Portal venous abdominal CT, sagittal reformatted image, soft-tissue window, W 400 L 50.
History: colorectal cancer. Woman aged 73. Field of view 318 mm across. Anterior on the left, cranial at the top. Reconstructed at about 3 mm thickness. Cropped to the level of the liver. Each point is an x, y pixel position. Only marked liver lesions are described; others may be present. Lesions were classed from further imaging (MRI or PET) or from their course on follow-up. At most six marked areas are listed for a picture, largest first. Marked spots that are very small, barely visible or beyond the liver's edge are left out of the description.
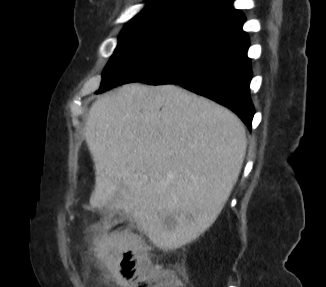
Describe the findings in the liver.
At least two marked liver lesions are seen on this plane. (1) 18 x 16 mm rounded hypoattenuating lesion in the right lobe, at (169, 221). (2) 13 x 10 mm hypoattenuating focal lesion in the right liver lobe, about 55 HU, at (191, 218).
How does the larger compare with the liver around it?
Lesion 1 has about 40 HU lower attenuation than the background liver (45 versus 85 HU).
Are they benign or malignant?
Both were classed as benign on MRI, PET or follow-up.